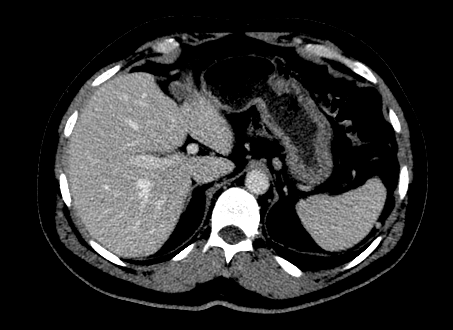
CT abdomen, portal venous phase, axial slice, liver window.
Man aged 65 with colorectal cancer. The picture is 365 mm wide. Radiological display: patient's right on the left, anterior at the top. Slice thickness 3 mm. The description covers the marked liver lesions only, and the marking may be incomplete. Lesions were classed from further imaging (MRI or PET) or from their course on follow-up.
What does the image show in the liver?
Oval hypoattenuating lesion in the liver, subcapsular, about 2.1 x 1.3 cm.
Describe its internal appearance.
Its attenuation is about 50 HU; the background liver is about 90 HU.
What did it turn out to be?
On further imaging or long-term follow-up, it proved benign.